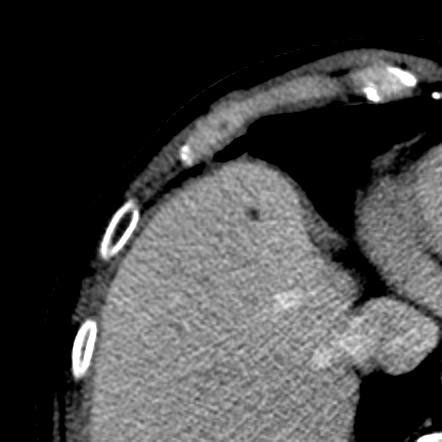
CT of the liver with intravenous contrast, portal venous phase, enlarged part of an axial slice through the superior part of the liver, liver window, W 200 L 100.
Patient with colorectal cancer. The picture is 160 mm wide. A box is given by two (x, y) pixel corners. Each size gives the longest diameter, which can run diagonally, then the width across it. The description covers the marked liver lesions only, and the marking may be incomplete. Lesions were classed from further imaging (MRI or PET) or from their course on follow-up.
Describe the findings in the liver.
This slice shows a hypoattenuating lesion of about 6 mm in the liver.
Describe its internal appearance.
It is under 1 cm, too small to characterize on CT.
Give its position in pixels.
It lies within (244, 206)-(261, 221).
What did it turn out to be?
On further imaging or long-term follow-up, it proved benign.